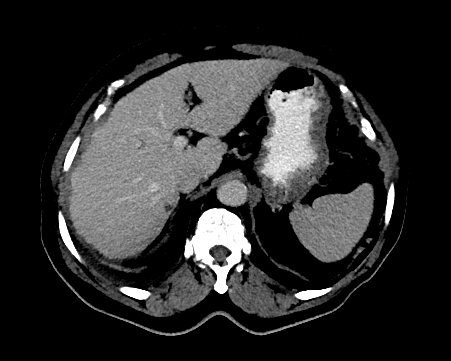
Portal venous abdominal CT, series of 4 axial images, cranial to caudal, liver window, W 180 L 80.
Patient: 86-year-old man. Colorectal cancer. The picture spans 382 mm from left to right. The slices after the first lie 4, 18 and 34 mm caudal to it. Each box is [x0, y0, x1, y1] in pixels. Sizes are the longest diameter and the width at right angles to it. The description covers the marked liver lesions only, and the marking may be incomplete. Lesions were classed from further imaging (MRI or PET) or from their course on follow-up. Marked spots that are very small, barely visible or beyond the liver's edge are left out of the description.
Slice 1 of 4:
This slice shows a hypoattenuating lesion of about 8 mm in the right lobe. It is too small to characterize. Its bounding box is [165, 204, 173, 212].
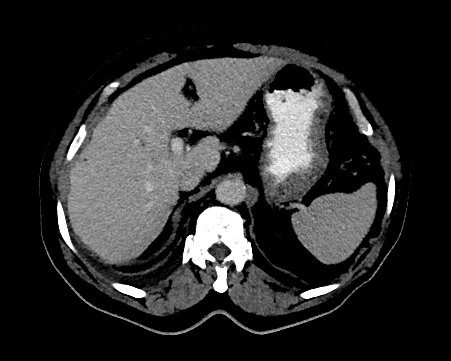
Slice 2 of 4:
There is a hypoattenuating lesion in the right liver lobe, measuring about 4 mm. It is too small to characterize. Location on the image: [83, 157, 87, 161].
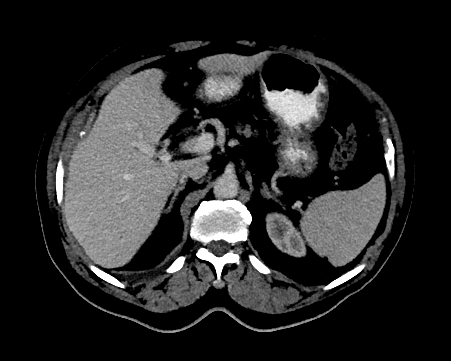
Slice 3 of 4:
No focal lesion was marked in the liver shown. Liver attenuation is about 90 HU.
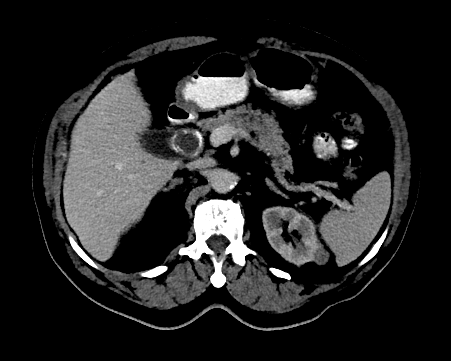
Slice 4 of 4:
No focal lesion was marked in the liver shown. The liver measures about 90 HU.
Summary: These slices show two marked liver lesions in the right lobe.
Outcome: On further imaging or long-term follow-up, both proved benign.